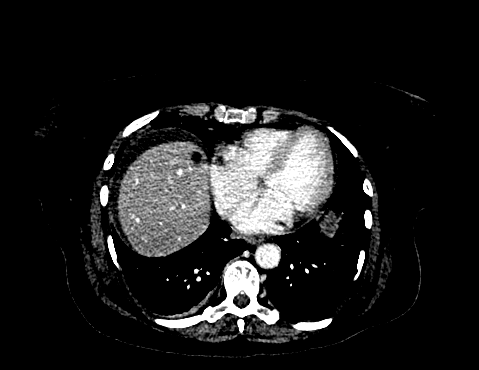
Contrast-enhanced abdominal CT, axial, coronal and sagittal views through a lesion, liver window, W 150 L 90.
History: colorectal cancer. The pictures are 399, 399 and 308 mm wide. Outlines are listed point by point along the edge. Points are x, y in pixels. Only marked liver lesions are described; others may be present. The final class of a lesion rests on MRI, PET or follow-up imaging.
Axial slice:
This slice shows a hypoattenuating lesion of about 14 x 11 mm in the liver. It is well defined. Its edge follows 192,148 198,150 201,153 201,162 197,164 191,162 189,159 189,153.
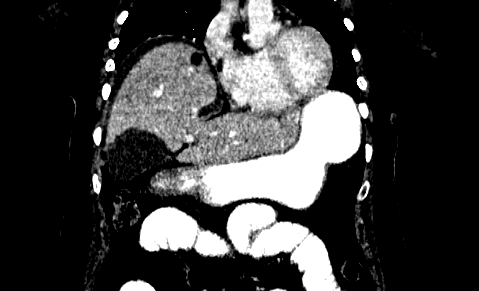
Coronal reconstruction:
12 x 11 mm. Its outline runs through 192,52 199,53 202,58 201,64 192,65 192,63 189,61.
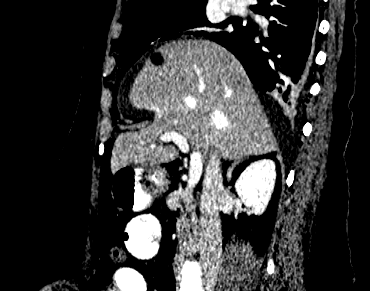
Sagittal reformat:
13 x 12 mm. Outline: 153,52 161,52 161,55 164,58 163,65 153,65 152,62 149,62 150,55.
IMPRESSION: The lesion has a longest axial diameter of 14 mm over all slices and a craniocaudal extent of 12 mm; its volume is about 0.96 mL.
Final class: Benign.